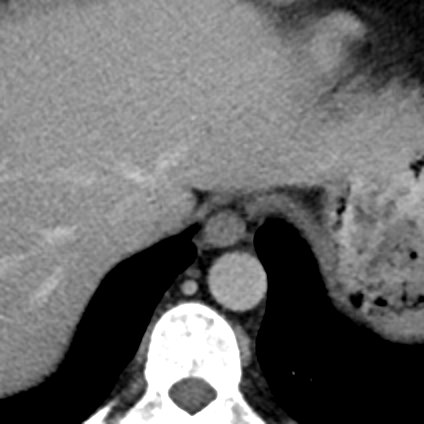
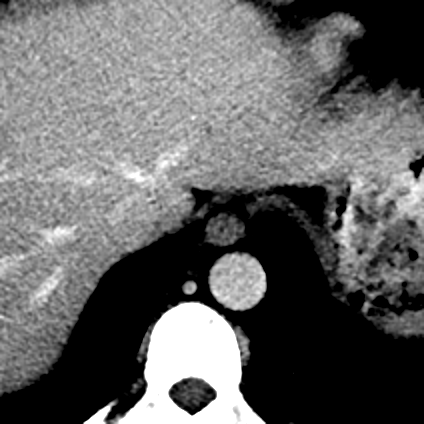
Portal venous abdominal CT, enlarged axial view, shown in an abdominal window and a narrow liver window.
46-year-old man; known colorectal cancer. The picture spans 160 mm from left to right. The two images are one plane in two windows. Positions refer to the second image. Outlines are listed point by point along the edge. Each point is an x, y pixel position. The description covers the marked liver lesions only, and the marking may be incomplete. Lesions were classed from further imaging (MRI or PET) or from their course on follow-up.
Mildly hypoattenuating lesion in the left hepatic lobe, about 6 x 4 mm. It is too small to characterize on this CT alone. Outline: 208,120 211,122 209,135 204,135 202,126. It was classed as benign on MRI, PET or follow-up.